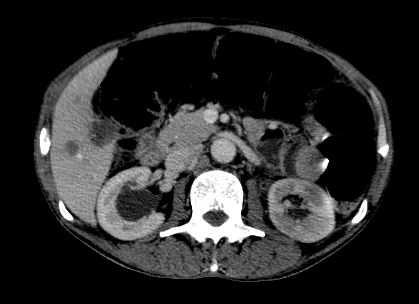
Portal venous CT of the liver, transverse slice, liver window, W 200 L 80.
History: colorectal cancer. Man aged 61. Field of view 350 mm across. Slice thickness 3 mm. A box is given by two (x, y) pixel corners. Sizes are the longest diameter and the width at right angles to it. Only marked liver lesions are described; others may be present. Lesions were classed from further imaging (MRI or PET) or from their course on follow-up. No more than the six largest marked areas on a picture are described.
- Findings: This slice shows two marked liver lesions. (1) Round hypoattenuating focal lesion, 22 by 20 mm, in the right liver lobe, within (90, 122)-(115, 146). (2) Hypoattenuating focal lesion, 12 by 11 mm, about 50 HU, in the right lobe, within (65, 142)-(78, 155).
- Appearance: Lesion 1's attenuation is about 30 HU; the background liver is about 80 HU.
- Impression: Two liver lesions in the right lobe, the larger 22 mm on this slice.
- Outcome: Both proved malignant.